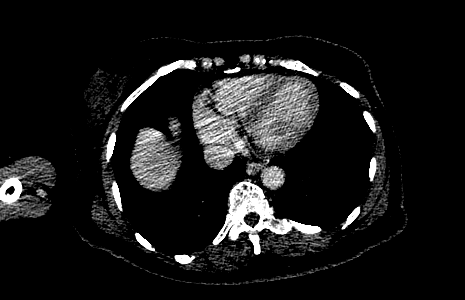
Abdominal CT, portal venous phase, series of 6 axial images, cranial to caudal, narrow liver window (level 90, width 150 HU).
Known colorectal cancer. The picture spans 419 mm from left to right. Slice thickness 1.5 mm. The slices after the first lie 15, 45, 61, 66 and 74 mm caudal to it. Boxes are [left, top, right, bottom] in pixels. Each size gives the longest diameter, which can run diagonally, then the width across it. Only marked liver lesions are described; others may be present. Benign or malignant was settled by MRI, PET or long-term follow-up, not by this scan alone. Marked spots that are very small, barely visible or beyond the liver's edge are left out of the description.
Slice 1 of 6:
No liver lesion was outlined on this slice.
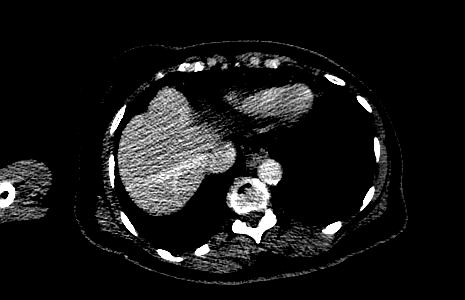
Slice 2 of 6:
No liver lesion was outlined on this slice.
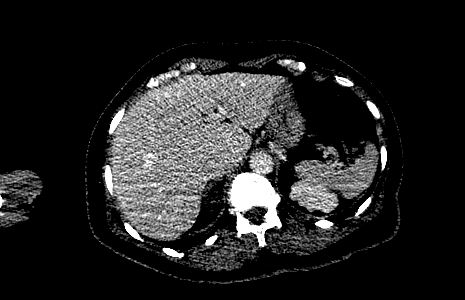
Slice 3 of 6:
No liver lesion is outlined on this slice.
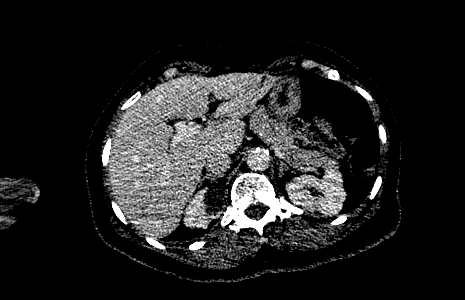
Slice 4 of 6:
There is a hypoattenuating lesion in the right hepatic lobe, measuring about 8 mm. Location on the image: [139, 203, 147, 211]. It proved to be benign.
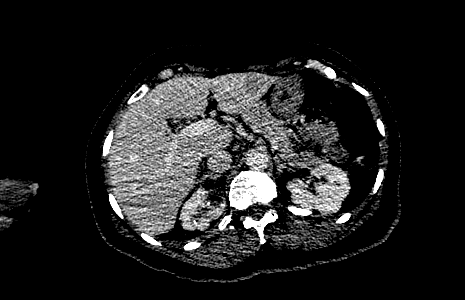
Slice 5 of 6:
Mildly hypoattenuating lesion in the left liver lobe, about 29 by 23 mm. It has about 10 HU lower attenuation than the background liver (85 versus 95 HU). Position: [243, 72, 270, 97]. It proved to be malignant.
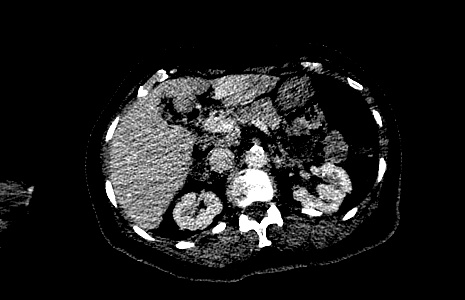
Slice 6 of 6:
This slice shows an ovoid hypoattenuating lesion of about 24 by 15 mm in the left hepatic lobe. It has about 20 HU lower attenuation than the background liver (80 versus 100 HU). It lies within [247, 76, 273, 93]. It proved malignant.
Impression: Two liver lesions are marked in the scan, one in each lobe. Over all its slices, the larger spans 32 mm transverse, 26 mm anteroposterior and 24 mm craniocaudal, volume about 5.9 mL.
Outcome: Of these, one was classed as malignant and one as benign.